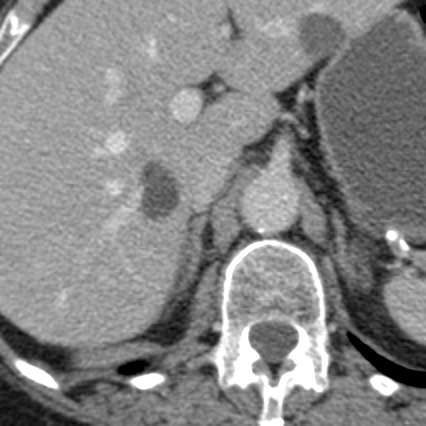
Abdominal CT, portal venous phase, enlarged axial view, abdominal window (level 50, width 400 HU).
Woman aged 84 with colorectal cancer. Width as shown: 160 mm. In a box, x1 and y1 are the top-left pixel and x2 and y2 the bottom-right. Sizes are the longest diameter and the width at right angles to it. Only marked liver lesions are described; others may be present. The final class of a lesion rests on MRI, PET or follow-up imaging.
Description: Two marked liver lesions are seen on this slice. (1) 23 x 15 mm oval markedly hypoattenuating focal lesion in the liver, within x1=140 y1=162 x2=181 y2=221. (2) Hypoattenuating lesion, 18 x 17 mm, about 25 HU, in the left lobe, within x1=300 y1=14 x2=347 y2=59. Lesion 1 has about 90 HU lower attenuation than the background liver (5 versus 95 HU). It is well circumscribed.
IMPRESSION: Two liver lesions, the larger 23 mm on this slice.
Outcome: Both were benign.